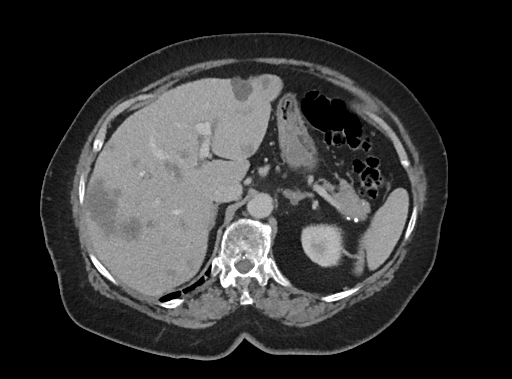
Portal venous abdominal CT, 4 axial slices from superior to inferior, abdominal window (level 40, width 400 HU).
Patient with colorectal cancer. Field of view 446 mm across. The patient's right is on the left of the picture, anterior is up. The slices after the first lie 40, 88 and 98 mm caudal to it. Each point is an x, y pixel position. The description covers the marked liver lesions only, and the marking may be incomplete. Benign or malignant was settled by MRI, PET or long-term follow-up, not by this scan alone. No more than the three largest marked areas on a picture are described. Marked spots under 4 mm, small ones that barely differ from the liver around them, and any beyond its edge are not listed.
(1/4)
At least ten marked areas are seen in the liver on this slice. Some of them join outside this slice. (1) 6.4 x 3.8 cm irregularly shaped hypoattenuating lesion in the right lobe, at (102, 204). (2) Markedly hypoattenuating focal lesion, 2.1 x 1.6 cm, about 15 HU, in the left hepatic lobe, subcapsular, at (241, 89). (3) Oval hypoattenuating lesion, 2.0 x 1.1 cm, about 45 HU, in the liver, at (172, 169). Area 1 measures about 35 HU relative to about 80 HU in the background liver. Area 1 was malignant; areas 2 and 3 were benign.
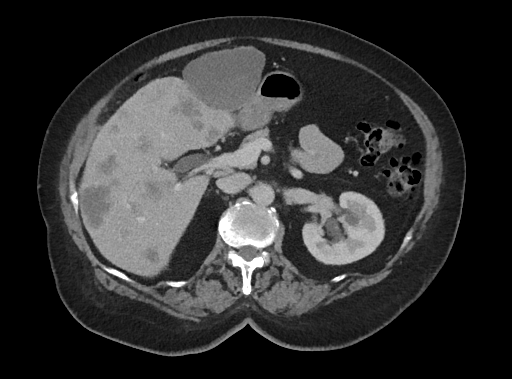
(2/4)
At least nine marked areas are seen in the liver on this slice. Areas 1 and 3 join outside this slice. (1) 7.1 x 5.4 cm oval markedly hypoattenuating focal lesion mainly in the left lobe, extending to the liver capsule, at (227, 79). (2) Heterogeneous mass, 6.7 x 2.9 cm, mostly 25 to 50 HU, in the right liver lobe, at (96, 200). (3) 2.5 x 1.8 cm hypoattenuating focal lesion in the liver, about 45 HU, at (186, 108). Area 1 measures about 15 HU relative to about 80 HU in the background liver. All of them were classed as malignant.
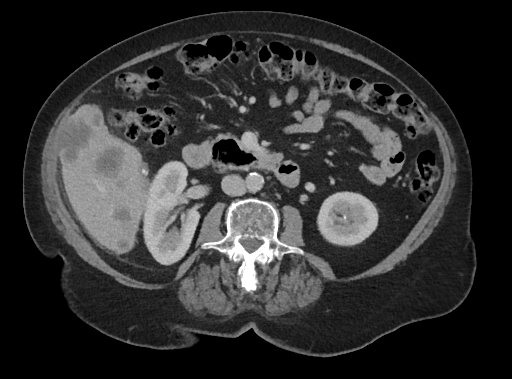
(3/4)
At least six marked liver lesions are seen on this slice. (1) 4.0 x 2.4 cm hypoattenuating lesion in the right lobe, at (77, 136). (2) Round heterogeneous lesion, 2.9 x 2.7 cm, mostly 20 to 45 HU, in the right liver lobe, at (110, 163). (3) Heterogeneous lesion, 1.8 x 1.4 cm, mostly 30 to 55 HU, in the right hepatic lobe, at (123, 215). Lesion 1 has about 45 HU lower attenuation than the background liver (30 versus 75 HU). All of them were classed as malignant.
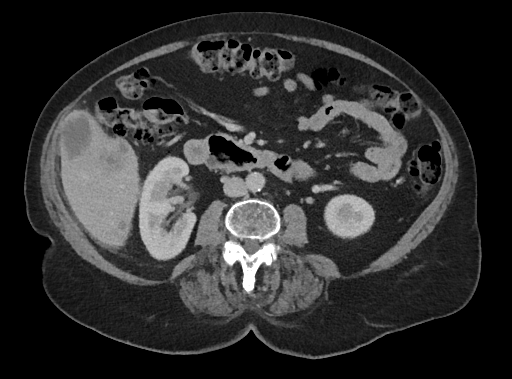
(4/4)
Three focal liver lesions are marked on this slice. (1) Hypoattenuating lesion, 4.1 x 2.8 cm, in the right lobe, at (77, 134). (2) Hypoattenuating lesion, 2.9 x 2.2 cm, about 55 HU, in the right liver lobe, at (112, 162). (3) 0.8 cm hypoattenuating lesion in the right lobe, with the slice passing through its inferior margin, at (123, 226). Lesion 1's attenuation is about 25 HU; the background liver is about 75 HU. All of them proved to be malignant.
Summary: Disseminated liver lesions, more than 15 in both lobes. Over all slices, the largest is 8.4 x 6.6 x 5.6 cm in extent (transverse x anteroposterior x craniocaudal), about 110 mL.
Outcome: Some proved malignant and some benign.